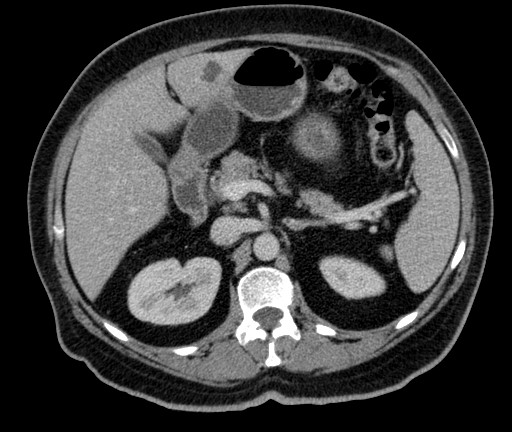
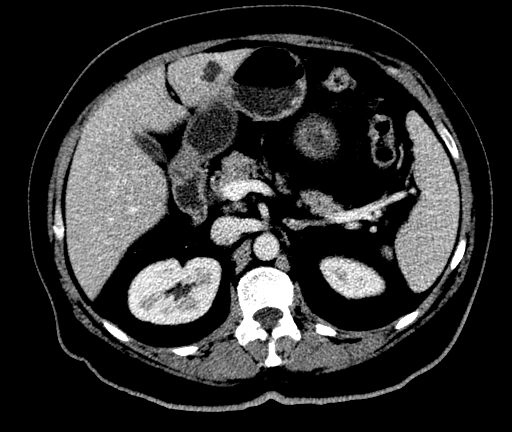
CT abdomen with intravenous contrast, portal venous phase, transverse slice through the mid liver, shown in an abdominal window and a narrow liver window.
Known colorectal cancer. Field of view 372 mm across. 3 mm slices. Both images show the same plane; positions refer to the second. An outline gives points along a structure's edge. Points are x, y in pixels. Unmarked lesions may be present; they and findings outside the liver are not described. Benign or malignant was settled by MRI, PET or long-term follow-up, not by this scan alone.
This slice shows an oval markedly hypoattenuating focal lesion of about 1.8 x 1.3 cm in the left liver lobe. It measures about 10 HU relative to about 80 HU in the background liver. Its margin is well defined. Outline: 208,60 216,61 222,68 214,81 209,83 204,80 202,81 200,78 203,73 202,69 205,67 205,64 208,62. It was classed as benign.